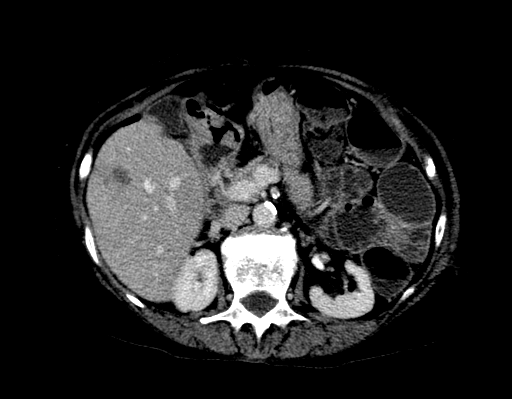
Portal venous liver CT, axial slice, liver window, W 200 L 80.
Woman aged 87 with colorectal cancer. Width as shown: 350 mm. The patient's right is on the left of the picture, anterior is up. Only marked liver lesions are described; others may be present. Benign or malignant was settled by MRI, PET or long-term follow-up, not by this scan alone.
{"findings": "Oval hypoattenuating lesion in the right liver lobe, about 18 by 13 mm. This slice passes through the superior margin of the lesion.", "appearance": "Its attenuation is about 55 HU; the background liver is about 95 HU.", "impression": "Oval hypoattenuating lesion of 18 mm in the right liver lobe.", "outcome": "It was classed as malignant on MRI, PET or follow-up."}